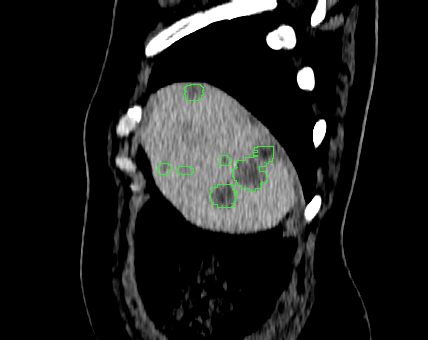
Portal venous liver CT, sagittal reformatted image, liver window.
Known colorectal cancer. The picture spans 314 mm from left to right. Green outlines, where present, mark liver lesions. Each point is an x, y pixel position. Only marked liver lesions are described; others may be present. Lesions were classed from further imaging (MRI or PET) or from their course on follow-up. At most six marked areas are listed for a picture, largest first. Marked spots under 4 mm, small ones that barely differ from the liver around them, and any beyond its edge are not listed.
FINDINGS: At least four marked areas are seen in the liver on this plane. Areas 1 and 2 are parts of one outlined lesion. (1) Irregularly shaped heterogeneous mass lesion, 38 x 26 mm, in the right liver lobe, posteriorly, at (247, 174). (2) Hypoattenuating focal lesion, 18 x 17 mm, about 45 HU, in the right hepatic lobe, at (223, 195). (3) 11 x 9 mm hypoattenuating focal lesion in the right lobe, about 55 HU, at (195, 91). (4) Hypoattenuating focal lesion, 6 x 4 mm, in the right hepatic lobe, at (224, 160). Area 4 is too small to characterize. Area 1 measures mostly 30 to 55 HU, relative to about 80 HU in the background liver.
Summary: Multiple liver lesions in the right lobe, up to 38 mm here.
Outcome: All of them were classed as malignant on MRI, PET or follow-up.